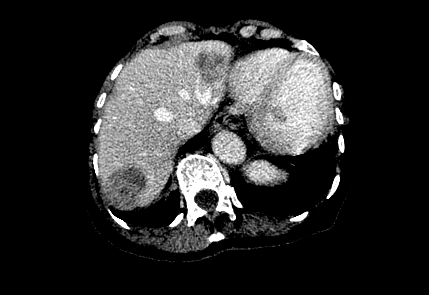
Portal venous CT of the liver, three planes through one lesion, narrow liver window (level 80, width 160 HU).
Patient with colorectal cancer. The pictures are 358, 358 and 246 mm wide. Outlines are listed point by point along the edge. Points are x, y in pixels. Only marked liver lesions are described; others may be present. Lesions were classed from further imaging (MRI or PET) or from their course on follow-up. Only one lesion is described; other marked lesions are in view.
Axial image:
A hypoattenuating mass is seen in the right liver lobe; it measures about 37 x 33 mm on this slice. It has about 40 HU lower attenuation than the background liver (60 versus 100 HU). Its edge follows 129,168 135,168 140,172 146,179 147,185 145,190 140,195 139,199 133,205 129,205 123,208 117,207 113,205 112,200 107,196 104,185 114,173 119,173.
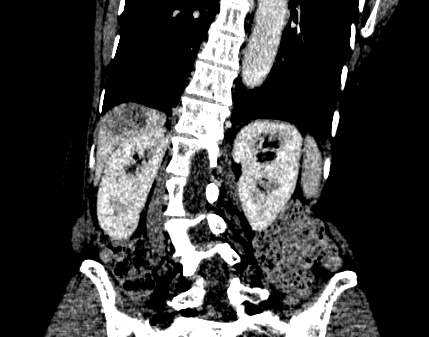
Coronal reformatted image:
37 x 28 mm. Outline: 125,102 137,102 138,104 141,104 145,108 147,115 147,123 145,126 142,126 137,132 131,132 130,130 128,132 121,133 111,132 105,125 105,120 108,118 110,113 114,111 114,109 117,109 121,104 124,104.
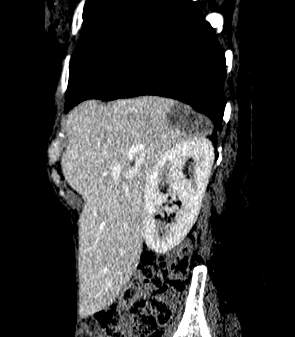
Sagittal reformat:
38 x 22 mm. Outline: 177,101 187,104 190,108 193,109 194,112 199,113 200,115 203,116 203,118 207,120 209,124 208,130 206,132 194,133 193,136 188,136 187,133 183,132 177,126 173,125 167,118 167,113 173,102.
IMPRESSION: Over all its slices, the lesion spans 37 mm transverse, 38 mm anteroposterior and 30 mm craniocaudal, volume about 15 mL.
Outcome: It was classed as malignant on MRI, PET or follow-up.